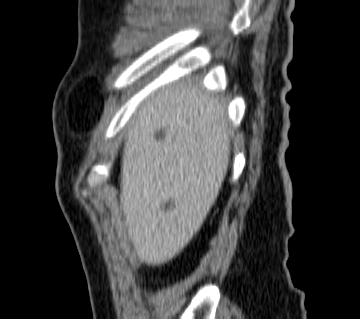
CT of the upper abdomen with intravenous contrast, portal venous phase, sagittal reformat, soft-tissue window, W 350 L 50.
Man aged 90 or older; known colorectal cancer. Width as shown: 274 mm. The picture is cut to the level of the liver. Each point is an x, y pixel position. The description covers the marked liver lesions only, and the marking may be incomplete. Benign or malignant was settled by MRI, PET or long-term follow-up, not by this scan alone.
This plane shows two marked liver lesions. (1) 14 by 9 mm hypoattenuating lesion in the right liver lobe, at (167, 205). (2) 12 by 9 mm hypoattenuating lesion in the right liver lobe, about 25 HU, with the plane passing through its right margin, at (162, 132). Lesion 1 measures about 30 HU relative to about 95 HU in the background liver. Its margin is well defined. Both were classed as benign on MRI, PET or follow-up.